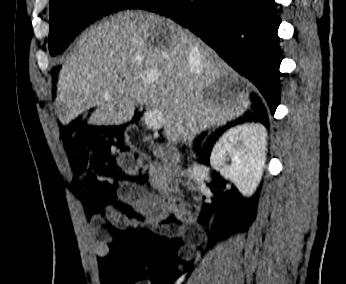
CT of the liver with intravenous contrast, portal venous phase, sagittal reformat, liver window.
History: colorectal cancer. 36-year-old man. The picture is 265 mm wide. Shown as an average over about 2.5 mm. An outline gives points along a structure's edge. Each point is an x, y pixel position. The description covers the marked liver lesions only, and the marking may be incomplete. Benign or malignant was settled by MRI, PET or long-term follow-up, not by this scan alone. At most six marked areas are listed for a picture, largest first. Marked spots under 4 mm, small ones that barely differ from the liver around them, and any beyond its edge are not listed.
FINDINGS: This plane shows at least two marked liver lesions. (1) 34 x 25 mm hypoattenuating lesion in the right liver lobe, posteriorly, subcapsular, outline 229,72 232,72 235,75 242,74 246,82 246,87 239,91 236,97 236,101 233,104 231,104 230,106 218,106 212,101 211,98 207,98 205,96 204,89 207,86 213,86 216,80 220,77 220,75 228,74. (2) Round hypoattenuating focal lesion, 24 x 22 mm, about 55 HU, in the liver, outline 162,20 166,20 166,23 171,28 170,46 166,49 151,48 149,46 149,42 147,41 149,28 153,27 154,25 161,24. Lesion 1 has about 30 HU lower attenuation than the background liver (55 versus 85 HU).
Summary: Multiple liver lesions, up to 34 mm here.
Final classification: Both proved malignant.